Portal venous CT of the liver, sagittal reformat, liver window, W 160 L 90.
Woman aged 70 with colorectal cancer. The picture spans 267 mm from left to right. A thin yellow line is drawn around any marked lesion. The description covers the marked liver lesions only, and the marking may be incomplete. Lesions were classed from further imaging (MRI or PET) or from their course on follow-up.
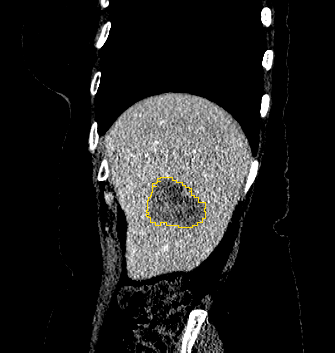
- Findings: This plane shows a hypoattenuating mass of about 49 by 39 mm in the right liver lobe.
- Appearance: It has about 40 HU lower attenuation than the background liver (65 versus 105 HU).
- Impression: Hypoattenuating mass in the right liver lobe, 49 mm on this plane.
- Outcome: Malignant.